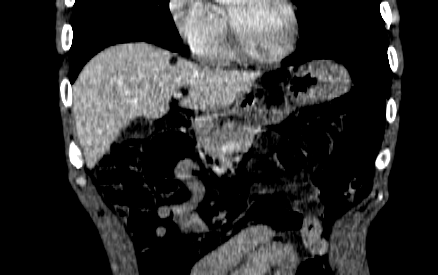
Liver CT, portal venous phase, coronal reconstruction, liver window, W 160 L 90.
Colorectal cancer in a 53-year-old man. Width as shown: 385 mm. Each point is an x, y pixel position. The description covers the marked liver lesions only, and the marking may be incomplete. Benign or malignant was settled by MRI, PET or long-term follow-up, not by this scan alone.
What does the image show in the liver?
This plane shows a hypoattenuating lesion of about 0.9 cm in the liver.
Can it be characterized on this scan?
It is too small to characterize.
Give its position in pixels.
Location on the image: (173, 60).
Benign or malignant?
On further imaging or long-term follow-up, it proved benign.